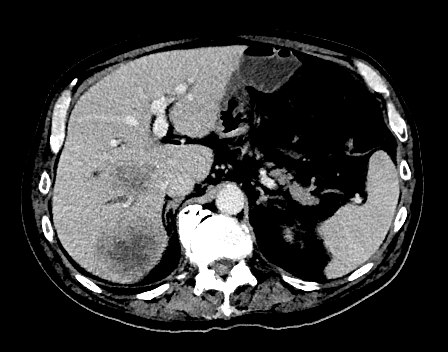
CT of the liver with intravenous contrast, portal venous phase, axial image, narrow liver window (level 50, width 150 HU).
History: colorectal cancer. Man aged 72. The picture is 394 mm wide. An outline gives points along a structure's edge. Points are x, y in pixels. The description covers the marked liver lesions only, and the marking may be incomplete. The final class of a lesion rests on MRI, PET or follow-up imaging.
Findings: One marked liver lesion is cut in two separate parts on this slice. (1) Ovoid heterogeneous mass, 56 by 42 mm, in the right liver lobe, posteriorly, outline 140,227 149,229 159,240 155,256 144,270 132,276 119,275 101,263 98,257 97,243 103,235 112,234 116,237 120,237 123,236 128,231. (2) 40 by 30 mm mildly hypoattenuating mass lesion in the right hepatic lobe, outline 147,160 152,162 154,166 156,167 153,170 149,181 145,185 147,188 146,191 138,194 132,194 129,191 122,190 116,185 112,174 112,170 116,166 123,163 143,164. Part 1 measures mostly 25 to 50 HU, relative to about 65 HU in the background liver.
Final classification: Malignant.